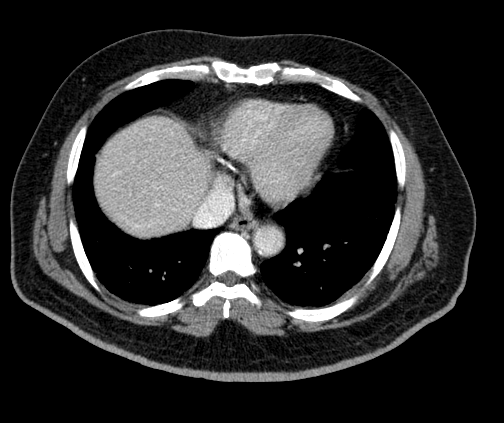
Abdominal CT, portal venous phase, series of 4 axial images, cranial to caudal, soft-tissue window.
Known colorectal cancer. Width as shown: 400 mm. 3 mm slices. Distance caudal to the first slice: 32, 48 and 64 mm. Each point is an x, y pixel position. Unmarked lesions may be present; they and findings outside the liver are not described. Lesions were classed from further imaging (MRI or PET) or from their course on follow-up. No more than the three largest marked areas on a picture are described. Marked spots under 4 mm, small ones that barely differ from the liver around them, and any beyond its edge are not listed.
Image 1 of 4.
No liver lesion is outlined on this slice. Liver attenuation is about 110 HU.
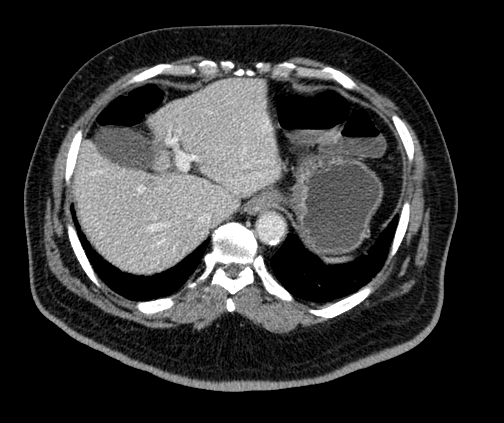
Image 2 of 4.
No liver lesion is outlined on this slice. Liver attenuation is about 110 HU.
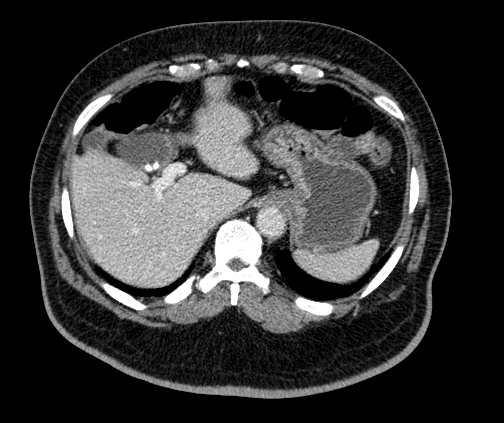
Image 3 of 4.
No liver lesion is outlined on this slice. The liver measures about 115 HU.
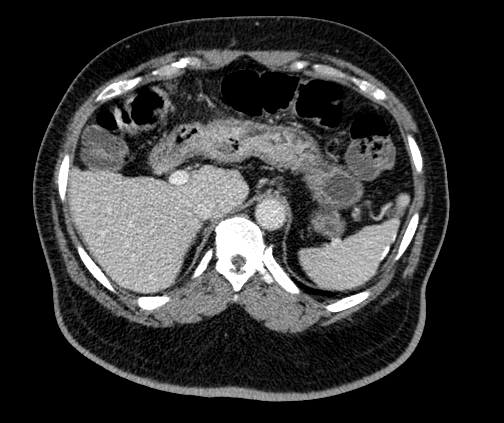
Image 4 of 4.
No focal lesion was marked in the liver shown. The liver measures about 115 HU.
IMPRESSION: No focal liver lesion, benign or malignant, was marked in this scan.